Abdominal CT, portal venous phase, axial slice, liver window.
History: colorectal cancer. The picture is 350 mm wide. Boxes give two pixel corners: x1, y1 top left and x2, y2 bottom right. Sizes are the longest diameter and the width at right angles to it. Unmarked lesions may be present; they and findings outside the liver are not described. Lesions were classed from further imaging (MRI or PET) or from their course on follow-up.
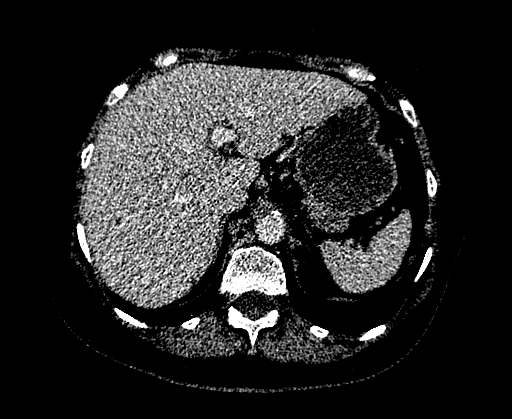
Two focal liver lesions are marked on this slice. (1) 9 mm hypoattenuating lesion in the left liver lobe, within x1=280 y1=131 x2=291 y2=142. (2) 7 mm hypoattenuating lesion in the right liver lobe, within x1=114 y1=217 x2=122 y2=226. They are under 1 cm, too small to characterize on CT. On further imaging or long-term follow-up, both proved benign.